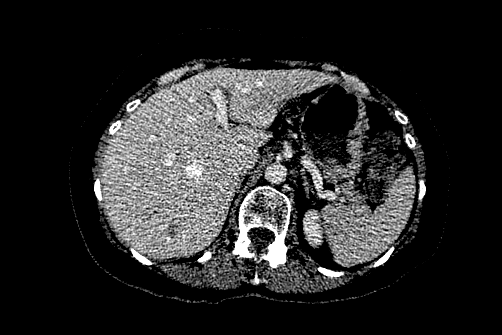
Portal venous abdominal CT, axial, coronal and sagittal views through a lesion, liver window, W 160 L 90.
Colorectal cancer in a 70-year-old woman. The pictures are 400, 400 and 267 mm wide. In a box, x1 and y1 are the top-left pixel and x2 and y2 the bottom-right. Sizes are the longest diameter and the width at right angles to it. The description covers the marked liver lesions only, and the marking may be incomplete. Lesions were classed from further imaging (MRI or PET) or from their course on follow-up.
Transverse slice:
A hypoattenuating lesion is seen in the right lobe, posteriorly; it measures about 1.3 x 1.0 cm on this slice. Its attenuation is about 75 HU; the background liver is about 105 HU. It lies within x1=166 y1=223 x2=178 y2=239.
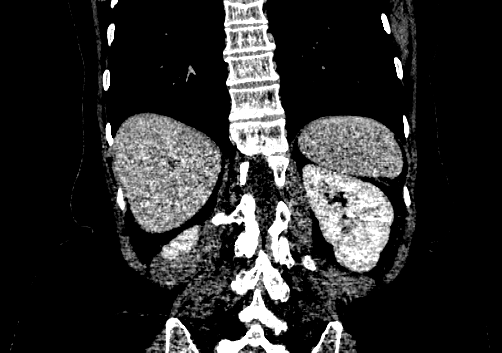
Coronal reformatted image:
1.3 x 1.0 cm. It lies within x1=164 y1=157 x2=180 y2=168.
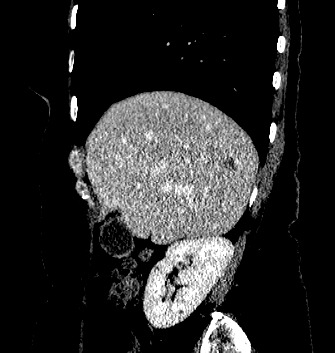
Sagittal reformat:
1.4 x 1.0 cm. Position: x1=221 y1=157 x2=238 y2=168.
Impression: Over all slices, the lesion is 1.4 x 1.5 x 1.0 cm in extent (transverse x anteroposterior x craniocaudal), about 0.78 mL.
Outcome: It was classed as malignant on MRI, PET or follow-up.